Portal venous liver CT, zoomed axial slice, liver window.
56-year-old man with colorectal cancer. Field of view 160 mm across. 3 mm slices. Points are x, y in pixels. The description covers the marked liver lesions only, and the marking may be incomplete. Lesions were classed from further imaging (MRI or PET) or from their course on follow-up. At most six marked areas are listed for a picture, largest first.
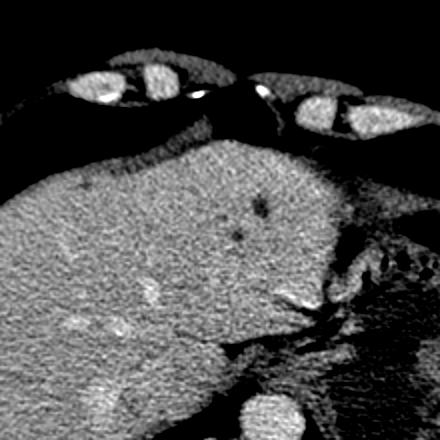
- Findings: Two marked liver lesions are seen on this slice. (1) Hypoattenuating focal lesion, 9 x 7 mm, in the left lobe, at (262, 209). (2) 5 mm hypoattenuating lesion in the left liver lobe, at (237, 235).
- Appearance: They are too small to characterize.
- Impression: Two liver lesions in the left lobe, the larger 9 mm on this slice.
- Outcome: On further imaging or long-term follow-up, both proved benign.